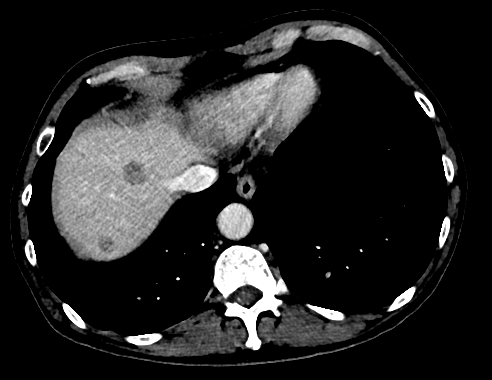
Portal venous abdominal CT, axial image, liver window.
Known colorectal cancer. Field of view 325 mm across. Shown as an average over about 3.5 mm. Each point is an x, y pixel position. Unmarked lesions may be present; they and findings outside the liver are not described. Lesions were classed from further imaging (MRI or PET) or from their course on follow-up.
Three focal liver lesions are marked on this slice. (1) 17 by 15 mm rounded hypoattenuating lesion in the right hepatic lobe, at (134, 173). (2) 14 by 13 mm round hypoattenuating focal lesion in the right liver lobe, about 75 HU, at (106, 244). (3) 13 by 11 mm hypoattenuating lesion in the liver, about 70 HU, with the slice passing through its superior margin, at (167, 117). Lesion 1 has about 40 HU lower attenuation than the background liver (70 versus 110 HU). All of them proved to be malignant.